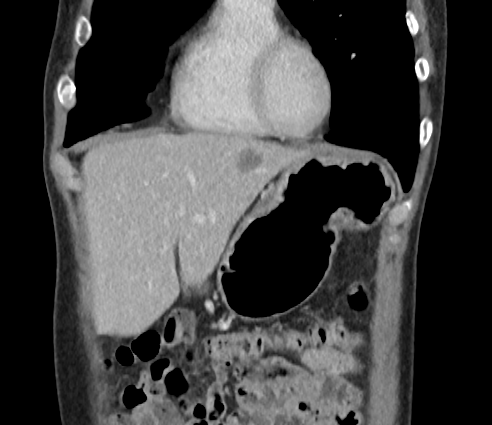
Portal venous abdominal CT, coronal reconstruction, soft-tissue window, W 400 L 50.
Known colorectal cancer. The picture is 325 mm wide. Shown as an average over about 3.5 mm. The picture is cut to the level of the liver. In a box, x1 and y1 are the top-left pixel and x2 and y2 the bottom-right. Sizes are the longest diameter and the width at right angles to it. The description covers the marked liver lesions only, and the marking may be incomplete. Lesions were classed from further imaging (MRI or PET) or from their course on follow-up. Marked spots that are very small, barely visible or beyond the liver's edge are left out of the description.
- Findings: A hypoattenuating lesion is seen in the left lobe; it measures about 1.9 x 1.7 cm on this plane.
- Appearance: It measures about 50 HU relative to about 100 HU in the background liver.
- Position: x1=234 y1=147 x2=263 y2=172.
- Impression: Hypoattenuating lesion in the left lobe, up to 1.9 cm here.
- Outcome: Malignant.